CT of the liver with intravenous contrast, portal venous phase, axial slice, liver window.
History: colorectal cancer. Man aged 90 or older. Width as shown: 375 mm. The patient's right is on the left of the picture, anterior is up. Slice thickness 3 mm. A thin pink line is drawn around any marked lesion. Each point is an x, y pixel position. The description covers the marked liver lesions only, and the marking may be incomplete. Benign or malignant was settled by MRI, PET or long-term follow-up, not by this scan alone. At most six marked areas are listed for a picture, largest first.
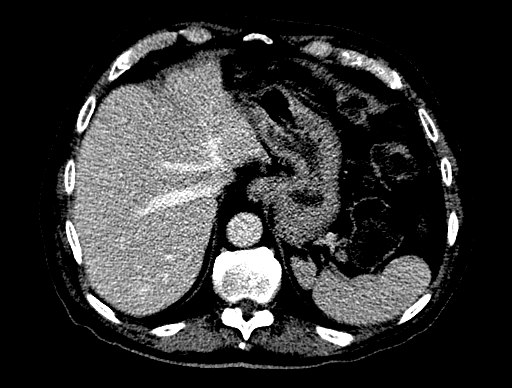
{"findings": "No focal liver lesion is marked on this slice. Liver attenuation is about 100 HU."}